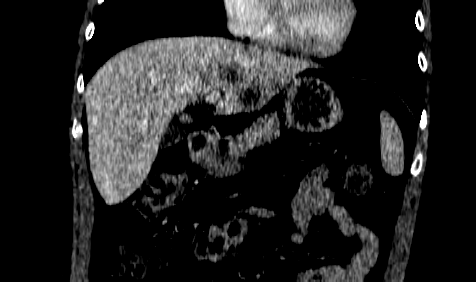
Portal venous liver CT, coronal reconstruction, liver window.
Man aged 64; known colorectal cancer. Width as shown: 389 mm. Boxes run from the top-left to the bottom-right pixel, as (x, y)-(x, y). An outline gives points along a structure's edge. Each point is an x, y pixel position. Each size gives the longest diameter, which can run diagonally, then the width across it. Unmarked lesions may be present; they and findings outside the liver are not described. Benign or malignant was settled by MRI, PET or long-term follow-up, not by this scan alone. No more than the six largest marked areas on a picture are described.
This plane shows three marked liver lesions. (1) Heterogeneous lesion, 53 by 38 mm, in the left liver lobe, outline (222, 61) (239, 61) (243, 75) (247, 81) (257, 81) (258, 83) (279, 83) (279, 87) (277, 90) (272, 90) (269, 97) (267, 97) (265, 102) (262, 104) (256, 104) (255, 107) (243, 109) (236, 102) (236, 86) (234, 83) (224, 82) (219, 75) (218, 69). (2) Hypoattenuating lesion, 10 by 8 mm, in the liver, with the plane passing through its posterior margin, within (200, 71)-(209, 82). (3) Hypoattenuating lesion, 12 by 6 mm, about 75 HU, in the left lobe, within (240, 47)-(254, 53). Most of lesion 1 measures between 25 and 80 HU, relative to about 95 HU in the background liver. MRI, PET or follow-up imaging showed all of them to be benign.